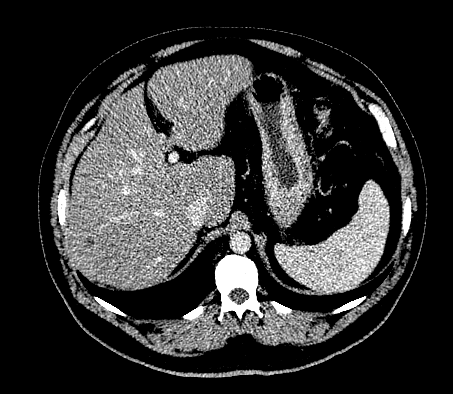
Contrast-enhanced CT of the liver, three planes through one lesion, narrow liver window (level 40, width 150 HU).
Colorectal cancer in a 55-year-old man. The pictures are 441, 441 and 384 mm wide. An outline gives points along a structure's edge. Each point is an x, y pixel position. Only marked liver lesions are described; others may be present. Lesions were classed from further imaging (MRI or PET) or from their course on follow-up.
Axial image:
This slice shows a hypoattenuating lesion of about 1.4 x 1.0 cm in the right lobe, posteriorly. Its attenuation is about 25 HU; the background liver is about 50 HU. Outline: 89,234 92,235 95,243 93,247 85,244 84,241 84,239.
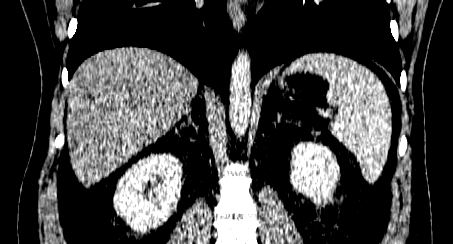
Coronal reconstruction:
1.2 x 0.9 cm. Its outline runs through 84,92 93,92 94,100 87,100 86,96 84,95.
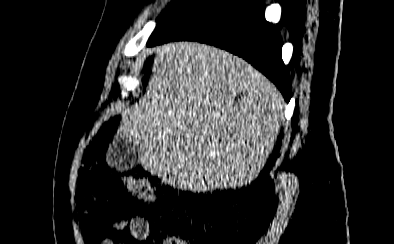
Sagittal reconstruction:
1.5 x 0.9 cm. Its outline runs through 236,92 246,92 246,95 244,95 241,100 233,100 233,96 236,95 234,93.
IMPRESSION: Across all its slices, the lesion extends 1.2 cm transverse, 1.5 cm anteroposterior and 0.8 cm craniocaudal, with a volume of about 0.66 mL.
Final class: Benign.